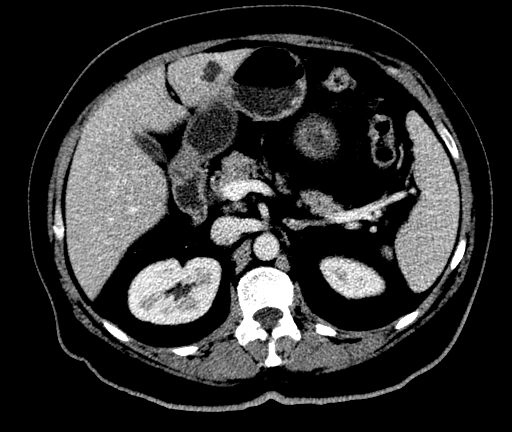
CT of the upper abdomen with intravenous contrast, portal venous phase, axial, coronal and sagittal views through a lesion, liver window.
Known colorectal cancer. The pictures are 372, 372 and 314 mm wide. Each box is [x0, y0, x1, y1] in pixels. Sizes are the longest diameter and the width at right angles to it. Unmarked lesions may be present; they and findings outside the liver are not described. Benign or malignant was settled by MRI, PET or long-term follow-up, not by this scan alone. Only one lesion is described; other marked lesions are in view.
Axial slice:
There is a markedly hypoattenuating focal lesion in the left lobe, measuring about 1.8 x 1.3 cm. It measures about 10 HU relative to about 80 HU in the background liver. Its margin is well defined. Location on the image: [200, 60, 222, 83].
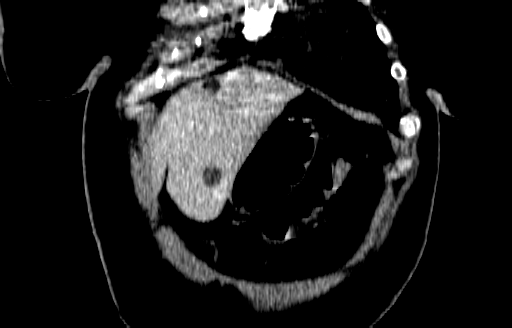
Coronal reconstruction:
1.7 x 1.4 cm. Location on the image: [201, 168, 222, 186].
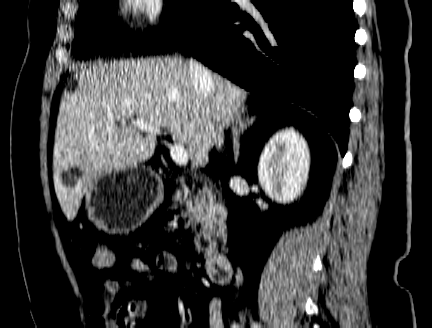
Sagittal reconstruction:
1.8 x 1.3 cm. Its bounding box is [60, 168, 84, 186].
Summary: Over all slices, the lesion is 1.7 x 1.8 x 1.6 cm in extent (transverse x anteroposterior x craniocaudal), about 2 mL.
Result of further work-up: Benign lesion.